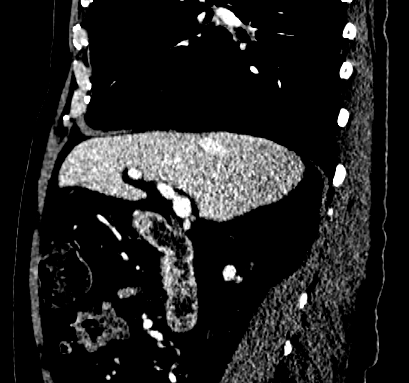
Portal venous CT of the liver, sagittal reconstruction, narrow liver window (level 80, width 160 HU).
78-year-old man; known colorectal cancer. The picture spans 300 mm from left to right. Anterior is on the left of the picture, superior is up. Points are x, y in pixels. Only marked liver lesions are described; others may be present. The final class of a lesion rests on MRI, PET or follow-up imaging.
{"findings": "No focal lesion was marked in the liver shown. Liver attenuation is about 110 HU."}